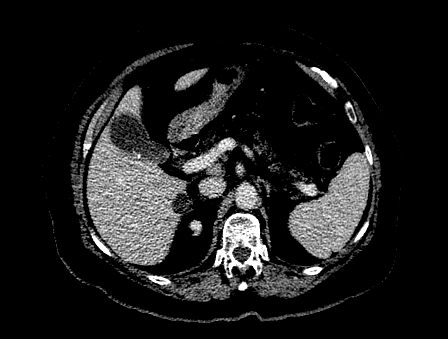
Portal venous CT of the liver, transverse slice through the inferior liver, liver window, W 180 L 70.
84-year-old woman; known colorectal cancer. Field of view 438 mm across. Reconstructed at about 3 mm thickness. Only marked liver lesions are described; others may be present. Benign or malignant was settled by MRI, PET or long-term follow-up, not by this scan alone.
- Findings: There is a rounded markedly hypoattenuating lesion in the right hepatic lobe, in its inferior part, subcapsular, measuring about 21 x 18 mm.
- Appearance: Its attenuation is about 0 HU; the background liver is about 85 HU.
- Impression: Rounded markedly hypoattenuating lesion in the right hepatic lobe, up to 21 mm here.
- Outcome: Benign lesion.